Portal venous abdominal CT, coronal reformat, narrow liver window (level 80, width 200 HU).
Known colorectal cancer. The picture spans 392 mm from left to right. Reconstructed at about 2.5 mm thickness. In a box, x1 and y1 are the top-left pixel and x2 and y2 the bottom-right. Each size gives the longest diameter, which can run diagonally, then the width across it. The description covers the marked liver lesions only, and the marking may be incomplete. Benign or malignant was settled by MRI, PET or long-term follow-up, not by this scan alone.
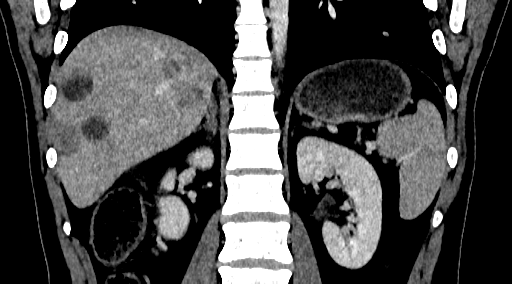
- Findings: This plane shows six marked areas in the liver. Some of them are parts of one outlined lesion. (1) 27 by 26 mm heterogeneous lesion in the right liver lobe, within x1=60 y1=67 x2=92 y2=101. (2) 28 by 22 mm hypoattenuating lesion in the right liver lobe, about 60 HU, within x1=52 y1=122 x2=79 y2=156. (3) 22 by 20 mm hypoattenuating lesion in the right liver lobe, about 30 HU, within x1=80 y1=114 x2=108 y2=140. (4) 22 by 13 mm hypoattenuating lesion in the liver, about 65 HU, within x1=179 y1=83 x2=203 y2=106. (5) Hypoattenuating focal lesion, 14 by 11 mm, about 60 HU, in the right liver lobe, within x1=165 y1=60 x2=181 y2=74. (6) 6 mm hypoattenuating lesion in the right hepatic lobe, within x1=184 y1=60 x2=191 y2=66.
- Appearance: Area 1 measures mostly 15 to 45 HU, relative to about 80 HU in the background liver.
- Impression: Multiple liver lesions, up to 28 mm here.
- Outcome: All of them proved malignant.